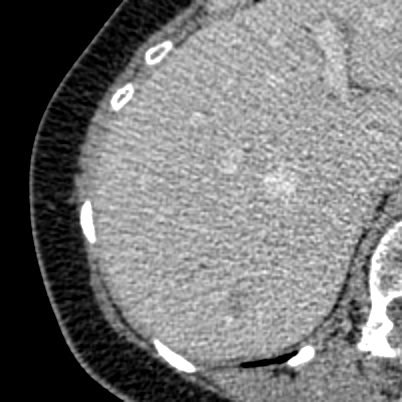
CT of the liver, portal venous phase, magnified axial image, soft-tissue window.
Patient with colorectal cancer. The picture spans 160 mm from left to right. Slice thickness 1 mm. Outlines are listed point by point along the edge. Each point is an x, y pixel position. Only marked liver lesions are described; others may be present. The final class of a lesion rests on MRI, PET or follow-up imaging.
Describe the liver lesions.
An ovoid hypoattenuating focal lesion is seen in the right liver lobe, posteriorly; it measures about 1.3 x 1.0 cm on this slice.
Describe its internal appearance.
Its attenuation is about 70 HU; the background liver is about 105 HU.
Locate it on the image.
Its outline runs through (240, 288) (249, 292) (249, 311) (245, 319) (236, 321) (228, 315) (224, 302) (232, 292).
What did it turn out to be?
MRI, PET or follow-up imaging showed it to be malignant.